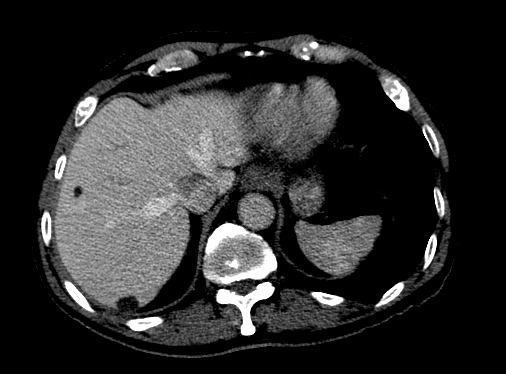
Liver CT with intravenous contrast, portal venous phase, axial, coronal and sagittal views through a lesion, narrow liver window (level 100, width 200 HU).
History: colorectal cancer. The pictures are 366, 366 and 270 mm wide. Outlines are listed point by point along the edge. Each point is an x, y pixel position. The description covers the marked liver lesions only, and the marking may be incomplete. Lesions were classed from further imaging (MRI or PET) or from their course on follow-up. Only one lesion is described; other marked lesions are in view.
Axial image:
There is an ovoid markedly hypoattenuating lesion in the right hepatic lobe, posteriorly, measuring about 18 x 12 mm. It has about 95 HU lower attenuation than the background liver (10 versus 105 HU). Its margin is well defined. Its edge follows 126,296 134,296 139,302 140,309 134,309 129,312 121,313 116,303.
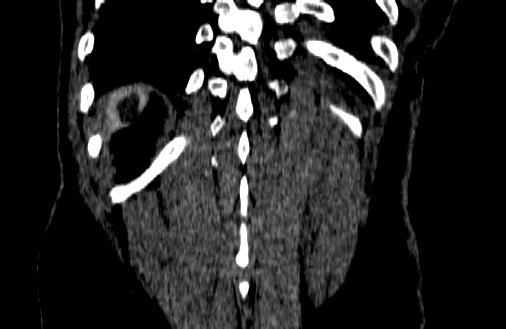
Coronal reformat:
26 x 19 mm. Outline: 130,91 136,91 136,93 139,94 140,112 139,115 137,115 136,118 133,119 132,124 125,124 125,122 121,118 119,111 117,110 117,102 121,100 122,97 125,96 125,94 129,94.
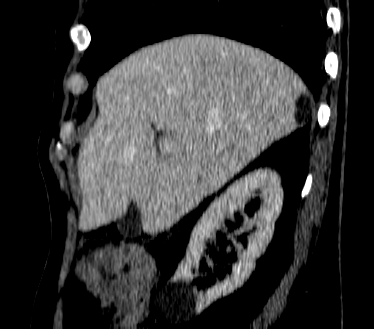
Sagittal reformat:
25 x 16 mm. Outline: 301,91 305,91 306,94 310,94 310,124 299,124 299,122 296,121 295,118 296,100 298,99.
IMPRESSION: Over all its slices, the lesion spans 18 mm transverse, 15 mm anteroposterior and 24 mm craniocaudal, volume about 2.8 mL.
Outcome: MRI, PET or follow-up imaging showed it to be benign.